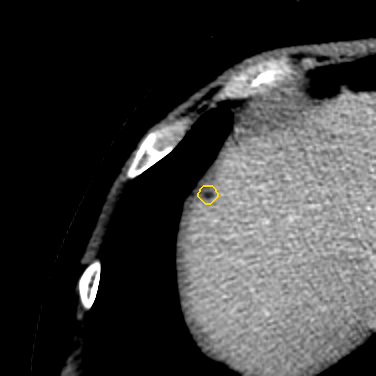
Abdominal CT, portal venous phase, zoomed axial slice, liver window, W 160 L 60.
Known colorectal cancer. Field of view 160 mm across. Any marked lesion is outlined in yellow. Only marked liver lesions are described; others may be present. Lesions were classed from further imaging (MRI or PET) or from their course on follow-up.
Description: There is a hypoattenuating lesion in the right lobe, measuring about 4 mm. It is under 1 cm, too small to characterize on CT.
Impression: Hypoattenuating lesion in the right lobe, 4 mm on this slice.
Outcome: On further imaging or long-term follow-up, it proved benign.